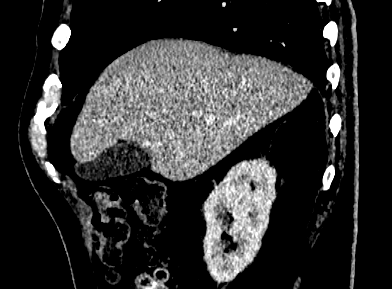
Portal venous CT of the liver, sagittal reconstruction, narrow liver window (level 70, width 180 HU).
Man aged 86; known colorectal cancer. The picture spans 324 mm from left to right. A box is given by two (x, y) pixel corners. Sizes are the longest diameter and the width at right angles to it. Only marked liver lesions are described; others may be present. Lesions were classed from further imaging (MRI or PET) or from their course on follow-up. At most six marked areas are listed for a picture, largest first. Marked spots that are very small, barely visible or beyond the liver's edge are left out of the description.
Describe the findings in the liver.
No liver lesion was outlined on this plane.